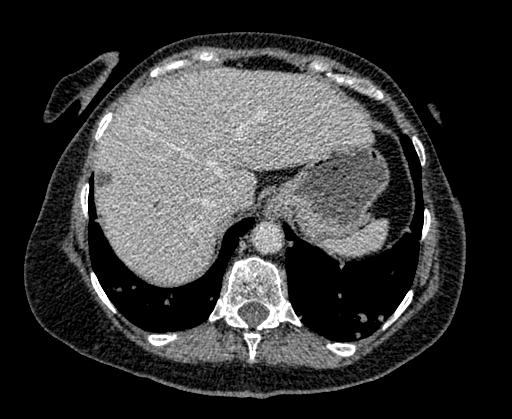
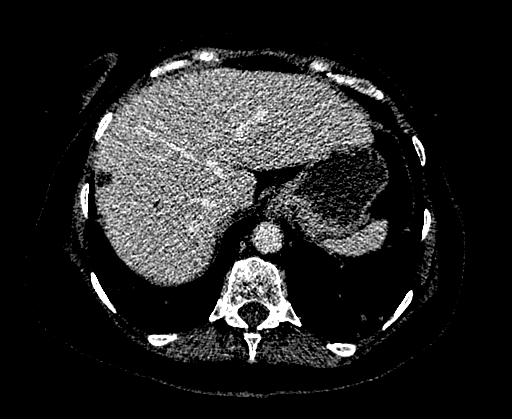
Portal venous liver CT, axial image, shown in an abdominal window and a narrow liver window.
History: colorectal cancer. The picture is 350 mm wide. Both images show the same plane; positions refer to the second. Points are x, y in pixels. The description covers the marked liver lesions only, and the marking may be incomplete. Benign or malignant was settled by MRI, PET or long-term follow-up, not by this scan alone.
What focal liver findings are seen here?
Two marked liver lesions are seen on this slice.
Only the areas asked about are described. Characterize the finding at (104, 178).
Round markedly hypoattenuating focal lesion in the right hepatic lobe, subcapsular, about 12 by 11 mm. It measures about 20 HU relative to about 100 HU in the background liver. It is well circumscribed. It was classed as benign.
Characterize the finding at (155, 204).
Hypoattenuating lesion in the right liver lobe, about 6 by 4 mm. It is too small to characterize on this CT alone. MRI, PET or follow-up imaging showed it to be benign.